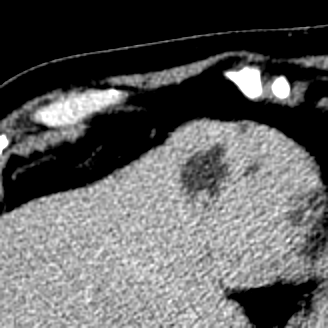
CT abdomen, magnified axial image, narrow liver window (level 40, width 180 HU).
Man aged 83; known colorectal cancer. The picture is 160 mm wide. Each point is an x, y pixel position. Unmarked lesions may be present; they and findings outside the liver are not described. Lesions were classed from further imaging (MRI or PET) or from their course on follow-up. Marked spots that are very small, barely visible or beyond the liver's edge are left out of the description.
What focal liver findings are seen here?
At least four marked liver lesions are seen on this slice.
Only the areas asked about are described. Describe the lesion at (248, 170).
Hypoattenuating focal lesion in the left liver lobe, about 11 by 6 mm. It proved benign.
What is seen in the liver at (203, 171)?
Markedly hypoattenuating focal lesion in the liver, about 31 by 25 mm. Its attenuation is about 5 HU; the background liver is about 70 HU. Its margin is well defined. It proved benign.
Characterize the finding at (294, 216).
Markedly hypoattenuating lesion in the left lobe, about 10 by 9 mm. This slice passes through the inferior margin of the lesion. It measures about 20 HU relative to about 65 HU in the background liver. It was classed as benign.